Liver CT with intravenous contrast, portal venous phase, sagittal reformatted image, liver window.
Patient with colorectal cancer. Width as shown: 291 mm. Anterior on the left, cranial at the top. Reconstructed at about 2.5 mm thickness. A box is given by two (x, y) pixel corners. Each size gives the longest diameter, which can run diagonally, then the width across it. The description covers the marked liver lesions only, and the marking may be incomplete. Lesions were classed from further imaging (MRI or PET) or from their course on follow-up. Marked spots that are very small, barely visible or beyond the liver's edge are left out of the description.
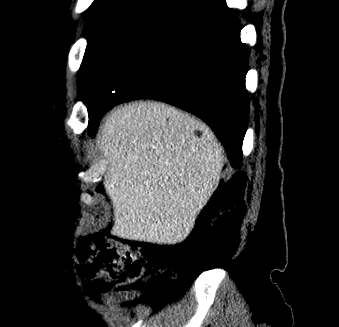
FINDINGS: A hypoattenuating lesion is seen in the right lobe; it measures about 8 mm on this plane. It is too small to characterize. Its bounding box is (194, 128)-(202, 136).
Impression: Hypoattenuating lesion of 8 mm in the right lobe.
Outcome: It was classed as benign on MRI, PET or follow-up.